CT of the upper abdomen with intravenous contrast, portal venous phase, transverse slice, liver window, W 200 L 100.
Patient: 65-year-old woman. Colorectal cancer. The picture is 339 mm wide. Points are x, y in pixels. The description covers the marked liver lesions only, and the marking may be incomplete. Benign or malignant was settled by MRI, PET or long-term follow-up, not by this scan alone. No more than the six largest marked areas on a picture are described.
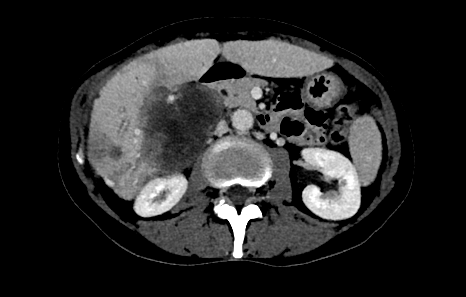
Findings: This slice shows two marked areas that are joined on neighboring slices. (1) 72 x 51 mm heterogeneous lesion in the liver, at (178, 122). (2) Rounded hypoattenuating lesion, 10 x 9 mm, about 60 HU, in the right liver lobe, at (116, 153). Part 1 measures mostly 25 to 60 HU, relative to about 105 HU in the background liver.
Result of further work-up: The lesion proved malignant.